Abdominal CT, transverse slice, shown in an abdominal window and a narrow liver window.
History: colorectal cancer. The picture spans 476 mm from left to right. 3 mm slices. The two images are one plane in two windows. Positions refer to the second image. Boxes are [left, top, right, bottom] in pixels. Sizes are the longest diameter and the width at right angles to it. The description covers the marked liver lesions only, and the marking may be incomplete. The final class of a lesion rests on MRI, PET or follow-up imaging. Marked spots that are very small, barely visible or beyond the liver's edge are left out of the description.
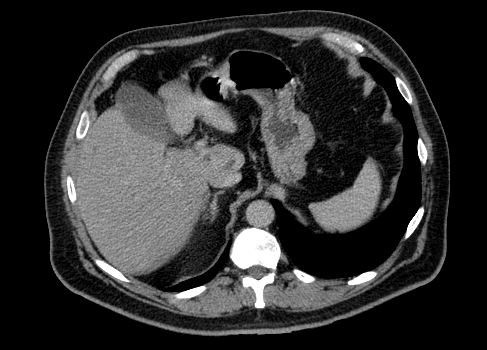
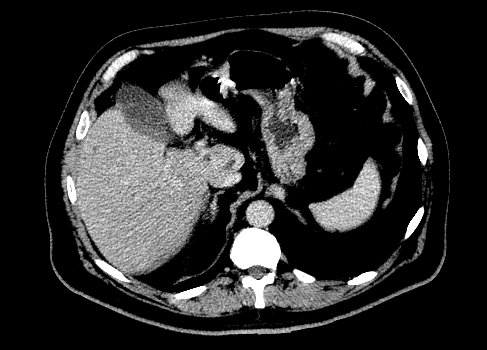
- Findings: At least three marked liver lesions are seen on this slice. (1) 12 x 8 mm oval hypoattenuating lesion in the liver, within [225, 160, 235, 169]. (2) 8 mm hypoattenuating focal lesion in the liver, within [204, 154, 210, 160]. (3) Hypoattenuating lesion, 6 mm, in the right liver lobe, within [93, 145, 98, 150]. Lesions 2 and 3 are under 1 cm, too small to characterize on CT.
- Appearance: Lesion 1 has about 45 HU lower attenuation than the background liver (25 versus 70 HU).
- Impression: Multiple liver lesions, up to 12 mm here. All are hypoattenuating to the liver.
- Outcome: All of them proved benign.